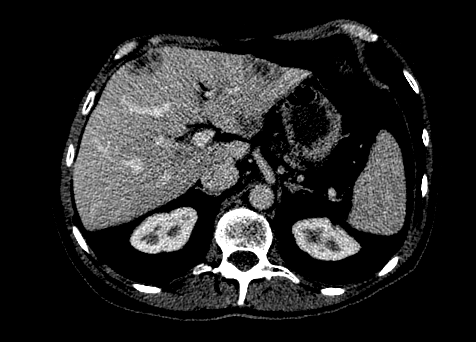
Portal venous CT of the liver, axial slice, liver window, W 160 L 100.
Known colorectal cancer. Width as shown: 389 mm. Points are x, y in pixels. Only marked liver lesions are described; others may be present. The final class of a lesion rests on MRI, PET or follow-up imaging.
- Findings: Three focal liver lesions are marked on this slice. (1) Heterogeneous lesion, 3.6 x 1.8 cm, in the left lobe, subcapsular, at (263, 71). (2) Heterogeneous lesion, 2.9 x 1.8 cm, mostly 35 to 80 HU, in the liver, at (141, 64). (3) 1.5 x 1.3 cm round hypoattenuating focal lesion in the left liver lobe, with the slice passing through its inferior margin, at (247, 124).
- Appearance: Most of lesion 1 measures between 50 and 90 HU, relative to about 100 HU in the background liver.
- Impression: Multiple liver lesions, up to 3.6 cm here.
- Outcome: All of them were classed as benign on MRI, PET or follow-up.